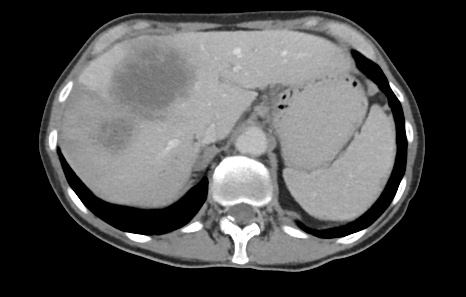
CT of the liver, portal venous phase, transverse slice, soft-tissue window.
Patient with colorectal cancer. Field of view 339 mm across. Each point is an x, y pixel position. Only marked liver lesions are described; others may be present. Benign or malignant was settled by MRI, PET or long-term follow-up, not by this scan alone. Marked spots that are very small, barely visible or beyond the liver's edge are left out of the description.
Findings: One marked liver lesion is cut in two separate parts on this slice. (1) 60 x 52 mm heterogeneous mass lesion in the liver, at (161, 76). (2) 25 x 24 mm round hypoattenuating focal lesion in the right hepatic lobe, about 45 HU, at (118, 130). Part 1 measures mostly 30 to 55 HU, relative to about 100 HU in the background liver.
Outcome: The lesion was classed as malignant on MRI, PET or follow-up.